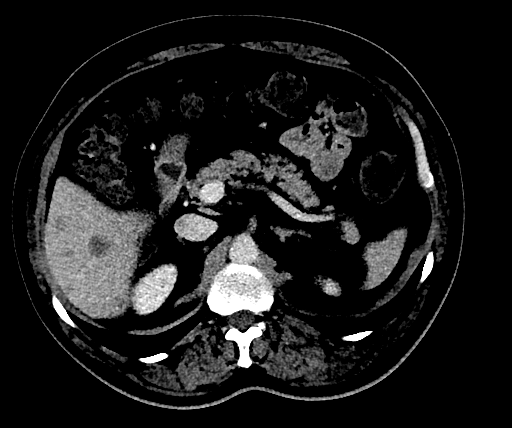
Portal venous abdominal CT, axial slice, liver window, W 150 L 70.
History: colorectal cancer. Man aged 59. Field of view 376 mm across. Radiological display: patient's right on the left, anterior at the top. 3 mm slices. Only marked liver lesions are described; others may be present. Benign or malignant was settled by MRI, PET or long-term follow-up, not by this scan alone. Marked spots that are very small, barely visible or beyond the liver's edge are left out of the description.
There is a rounded hypoattenuating lesion in the right hepatic lobe, measuring about 1.8 x 1.6 cm. Its attenuation is about 50 HU; the background liver is about 80 HU. It proved to be malignant.